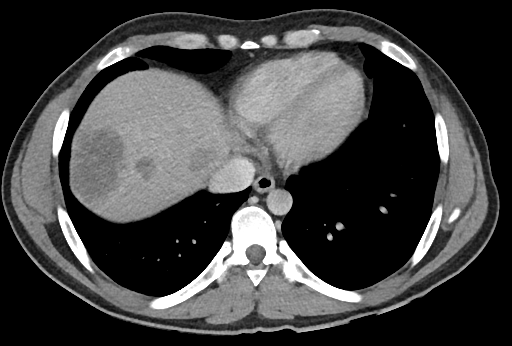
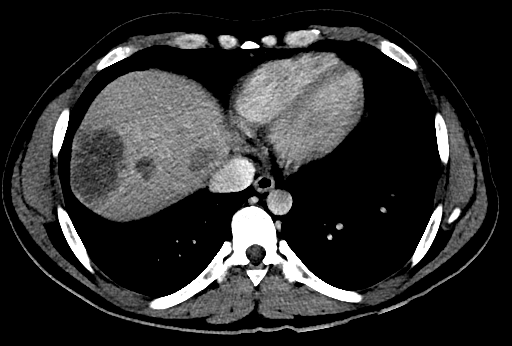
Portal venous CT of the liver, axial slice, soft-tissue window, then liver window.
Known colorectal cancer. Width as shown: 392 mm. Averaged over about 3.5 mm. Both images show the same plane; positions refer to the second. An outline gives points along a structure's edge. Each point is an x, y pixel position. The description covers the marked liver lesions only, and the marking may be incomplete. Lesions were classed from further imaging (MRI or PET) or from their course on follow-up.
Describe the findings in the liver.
Three focal liver lesions are marked on this slice. (1) Ovoid hypoattenuating mass, 62 x 45 mm, in the right hepatic lobe, extending to the liver capsule, outline (89, 127) (92, 130) (109, 127) (117, 132) (122, 140) (122, 163) (125, 165) (120, 175) (122, 180) (117, 189) (112, 192) (103, 203) (95, 205) (84, 203) (73, 192) (69, 182) (69, 165) (74, 140) (78, 132). (2) 26 x 18 mm ovoid hypoattenuating lesion in the liver, outline (199, 148) (214, 148) (217, 151) (218, 157) (207, 169) (200, 171) (192, 171) (189, 169) (190, 157) (191, 154). (3) 17 x 15 mm heterogeneous lesion in the right liver lobe, mostly 25 to 50 HU, outline (143, 158) (152, 159) (155, 164) (155, 170) (148, 180) (145, 180) (136, 168) (136, 164).
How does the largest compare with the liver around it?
Lesion 1's attenuation is about 30 HU; the background liver is about 80 HU.
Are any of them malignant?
All of them were classed as malignant on MRI, PET or follow-up.